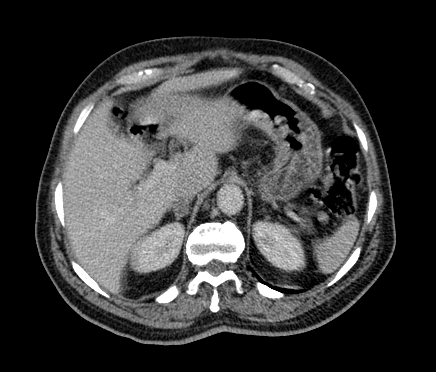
Abdominal CT, portal venous phase, axial slice, soft-tissue window.
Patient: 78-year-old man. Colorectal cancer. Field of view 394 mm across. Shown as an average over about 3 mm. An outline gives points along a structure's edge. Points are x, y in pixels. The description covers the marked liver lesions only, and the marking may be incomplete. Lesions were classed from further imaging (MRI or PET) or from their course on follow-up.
No liver lesion is outlined on this slice.